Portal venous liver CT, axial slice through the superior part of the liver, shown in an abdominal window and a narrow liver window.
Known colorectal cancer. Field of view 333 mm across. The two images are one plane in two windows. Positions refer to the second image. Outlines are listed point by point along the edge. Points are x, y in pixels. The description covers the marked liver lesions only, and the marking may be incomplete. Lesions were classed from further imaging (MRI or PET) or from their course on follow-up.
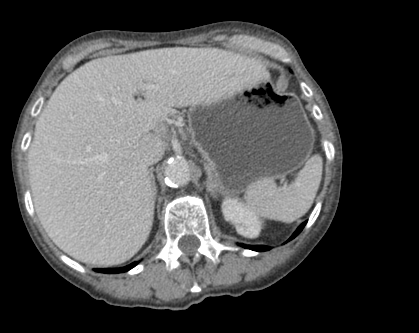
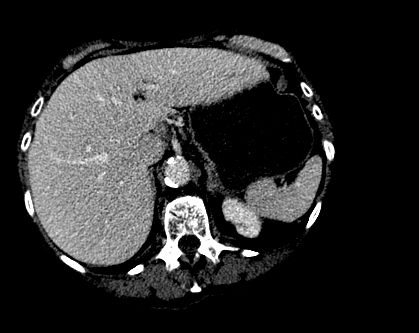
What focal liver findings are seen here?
No focal liver lesion is marked on this slice. The liver measures about 115 HU.